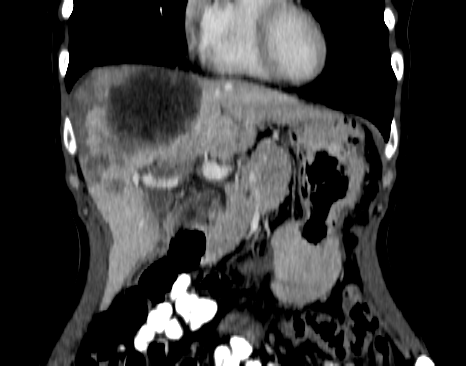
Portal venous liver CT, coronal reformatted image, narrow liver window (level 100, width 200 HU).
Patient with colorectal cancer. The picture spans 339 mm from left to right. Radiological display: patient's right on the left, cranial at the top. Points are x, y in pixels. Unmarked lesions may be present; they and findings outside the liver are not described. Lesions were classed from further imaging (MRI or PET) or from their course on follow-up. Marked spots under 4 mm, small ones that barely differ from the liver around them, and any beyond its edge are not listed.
- Findings: This plane shows three marked areas that are joined on neighboring planes. (1) 7.6 x 6.0 cm hypoattenuating lesion in the liver, extending to the liver capsule, at (155, 105). (2) 6.4 x 5.3 cm lobulated or irregular hypoattenuating mass in the liver, about 65 HU, at (164, 200). (3) Hypoattenuating focal lesion, 0.7 cm, in the right lobe, at (104, 160).
- Appearance: Part 1's attenuation is about 30 HU; the background liver is about 100 HU.
- Outcome: Malignant lesion.